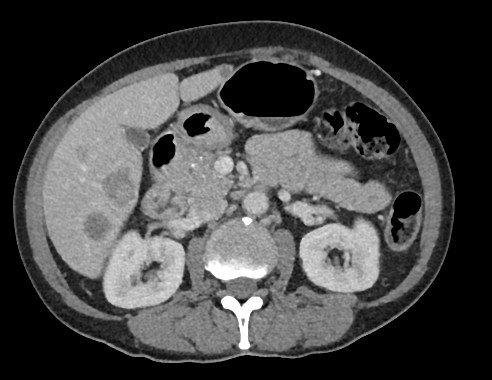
Portal venous CT of the liver, three planes through one lesion, abdominal window (level 50, width 400 HU).
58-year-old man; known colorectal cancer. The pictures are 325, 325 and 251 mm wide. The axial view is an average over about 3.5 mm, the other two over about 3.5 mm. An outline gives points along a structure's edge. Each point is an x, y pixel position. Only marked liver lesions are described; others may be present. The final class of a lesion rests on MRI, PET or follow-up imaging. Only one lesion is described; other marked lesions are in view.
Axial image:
Round heterogeneous lesion in the right liver lobe, about 2.8 x 2.5 cm. It measures mostly 60 to 80 HU, relative to about 105 HU in the background liver. Its outline runs through 121,166 126,166 131,169 131,174 136,182 136,191 132,199 129,199 126,204 123,206 116,206 112,205 108,198 99,190 99,185 104,174 108,170 113,167.
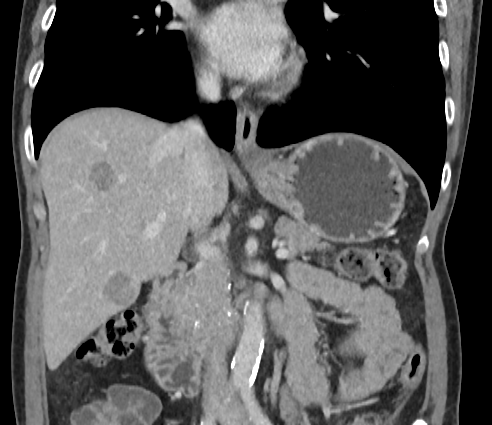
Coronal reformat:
2.5 x 2.4 cm. Its outline runs through 114,271 124,271 125,273 130,274 134,280 133,286 135,293 132,301 130,301 127,306 116,306 115,304 111,304 109,301 103,299 103,296 101,295 103,285 107,284 107,278 109,278 110,274.
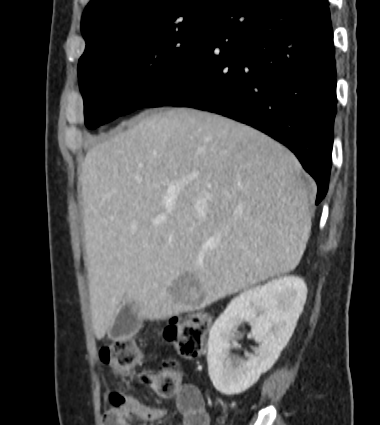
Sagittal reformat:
2.9 x 2.6 cm. Its outline runs through 182,271 191,271 192,273 196,273 196,277 198,280 201,280 201,284 204,285 204,290 207,295 205,303 200,306 183,306 180,303 172,303 166,292 166,285 168,280 175,278 176,274 181,273.
IMPRESSION: Across all its slices, the lesion extends 2.6 cm transverse, 3.1 cm anteroposterior and 2.4 cm craniocaudal, with a volume of about 7.4 mL.
Final class: Malignant.